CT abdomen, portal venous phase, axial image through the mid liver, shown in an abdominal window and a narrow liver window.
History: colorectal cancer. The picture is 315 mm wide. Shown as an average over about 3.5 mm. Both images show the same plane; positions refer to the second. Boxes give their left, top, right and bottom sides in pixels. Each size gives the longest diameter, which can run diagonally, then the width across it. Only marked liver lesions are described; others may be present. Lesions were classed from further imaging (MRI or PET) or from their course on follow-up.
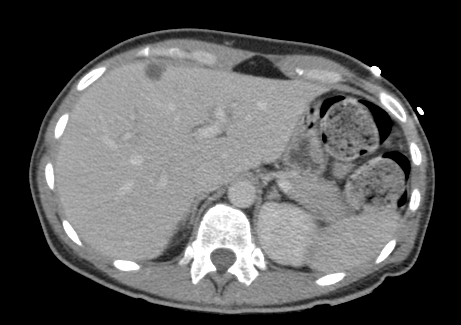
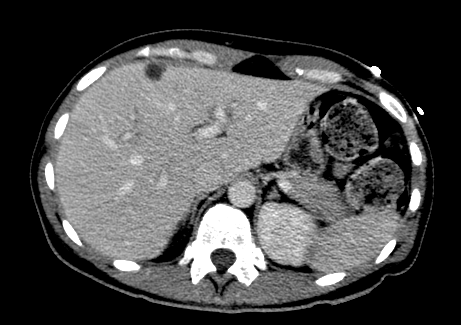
Findings: This slice shows a hypoattenuating focal lesion of about 15 by 13 mm in the liver. It measures about 25 HU relative to about 105 HU in the background liver. It lies within left=146, top=59, right=166, bottom=79.
Summary: Hypoattenuating focal lesion in the liver, 15 mm on this slice.
Outcome: Benign lesion.